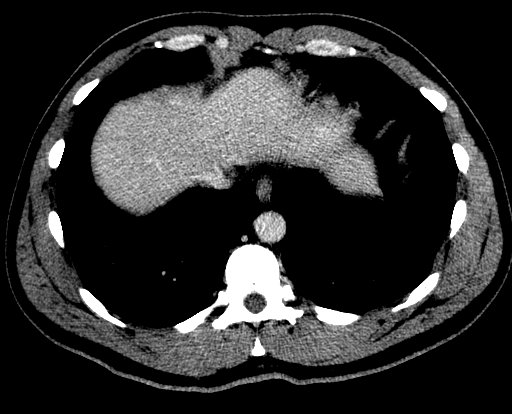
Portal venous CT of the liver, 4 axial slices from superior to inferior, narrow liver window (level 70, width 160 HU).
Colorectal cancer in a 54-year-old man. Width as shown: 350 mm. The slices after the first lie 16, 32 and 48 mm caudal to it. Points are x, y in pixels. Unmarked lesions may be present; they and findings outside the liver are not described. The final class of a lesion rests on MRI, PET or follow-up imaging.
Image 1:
No focal lesion was marked in the liver shown. Liver attenuation is about 90 HU.
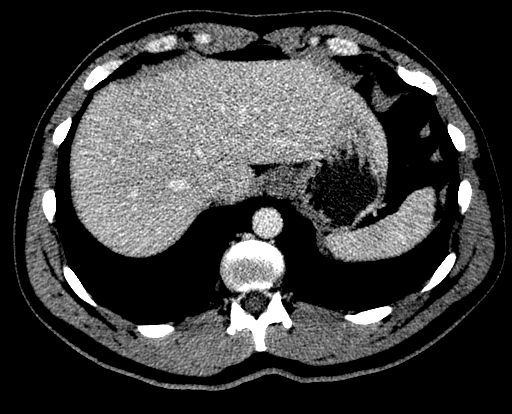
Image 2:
No liver lesion was outlined on this slice. Liver attenuation is about 90 HU.
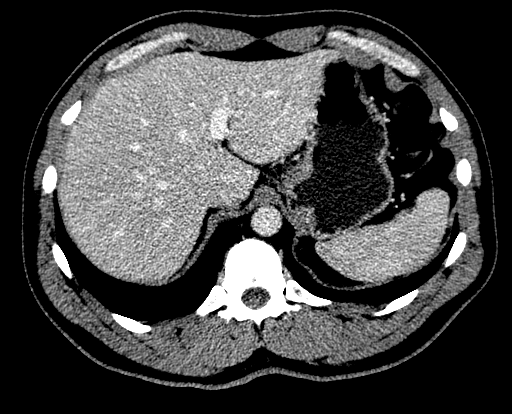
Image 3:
No liver lesion is outlined on this slice. Liver attenuation is about 95 HU.
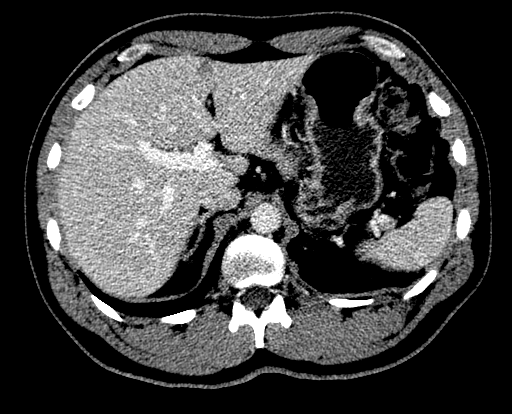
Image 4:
There is a round hypoattenuating lesion in the left hepatic lobe, measuring about 12 by 11 mm. Its attenuation is about 65 HU; the background liver is about 90 HU. It lies at (205, 66).
Conclusion: One liver lesion is marked in the scan in the left lobe. It has a longest axial diameter of 12 mm over all slices and a craniocaudal extent of 8 mm; its volume is about 0.67 mL.
Outcome: Benign.